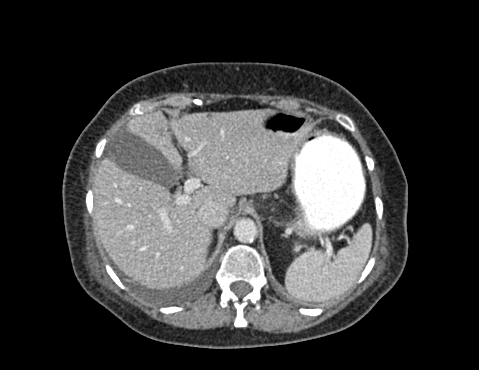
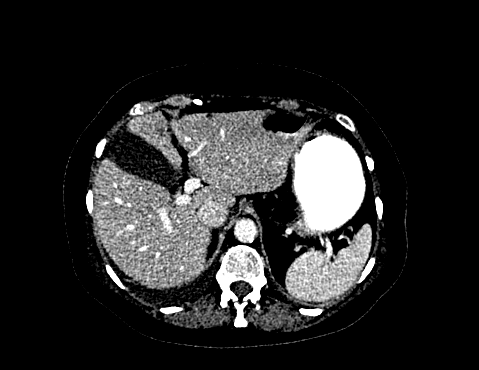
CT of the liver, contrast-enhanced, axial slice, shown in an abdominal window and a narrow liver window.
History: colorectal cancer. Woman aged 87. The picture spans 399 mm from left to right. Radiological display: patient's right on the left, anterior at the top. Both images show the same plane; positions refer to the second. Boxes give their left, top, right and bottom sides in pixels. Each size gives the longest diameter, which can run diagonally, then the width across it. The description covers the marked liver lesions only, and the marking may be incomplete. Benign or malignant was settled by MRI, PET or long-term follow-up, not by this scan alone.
Description: Two focal liver lesions are marked on this slice. (1) Hypoattenuating focal lesion, 1.0 x 0.7 cm, in the liver, within left=156, top=126, right=164, bottom=136. (2) Hypoattenuating focal lesion, 0.7 cm, in the left hepatic lobe, subcapsular, within left=205, top=112, right=212, bottom=118. Lesion 2 is too small to characterize.
IMPRESSION: Two liver lesions, the larger 1.0 cm on this slice.
Outcome: Both were benign.